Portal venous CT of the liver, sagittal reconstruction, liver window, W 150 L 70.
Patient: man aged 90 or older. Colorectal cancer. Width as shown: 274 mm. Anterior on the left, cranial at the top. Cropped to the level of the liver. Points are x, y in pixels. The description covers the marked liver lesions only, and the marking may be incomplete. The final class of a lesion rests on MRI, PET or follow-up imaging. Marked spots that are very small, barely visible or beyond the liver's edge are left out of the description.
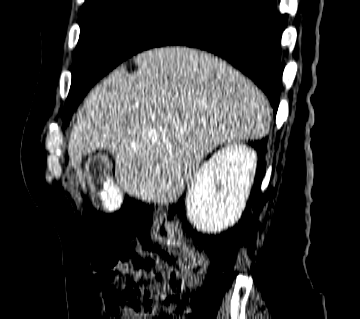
A markedly hypoattenuating lesion is seen in the right liver lobe, near the hepatic dome, subcapsular; it measures about 13 x 10 mm on this plane. It measures about 15 HU relative to about 90 HU in the background liver. Its margin is well defined. Location on the image: (130, 67). It proved benign.